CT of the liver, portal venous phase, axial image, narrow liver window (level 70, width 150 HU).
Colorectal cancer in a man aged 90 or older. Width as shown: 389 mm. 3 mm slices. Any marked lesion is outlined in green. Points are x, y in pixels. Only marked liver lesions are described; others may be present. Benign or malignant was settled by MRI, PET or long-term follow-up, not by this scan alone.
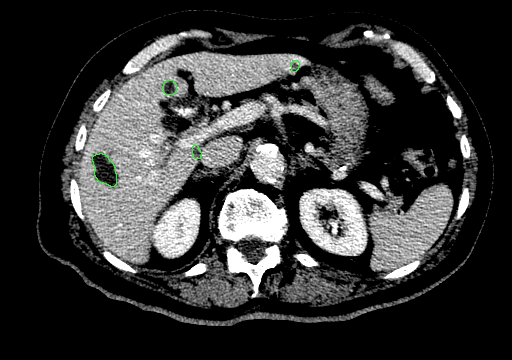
{"findings": "This slice shows four marked liver lesions. (1) 27 x 16 mm oval markedly hypoattenuating focal lesion in the right lobe, at (105, 172). (2) Hypoattenuating lesion, 8 mm, in the liver, at (169, 87). (3) Hypoattenuating lesion, 8 x 4 mm, in the liver, at (196, 152). (4) Hypoattenuating lesion, 6 x 4 mm, in the left lobe, at (295, 64). Lesions 2, 3 and 4 are too small to characterize.", "appearance": "Lesion 1's attenuation is about 10 HU; the background liver is about 95 HU. It is well defined.", "impression": "Multiple liver lesions in both lobes, up to 27 mm here. All are hypoattenuating to the liver.", "outcome": "All of them proved benign."}